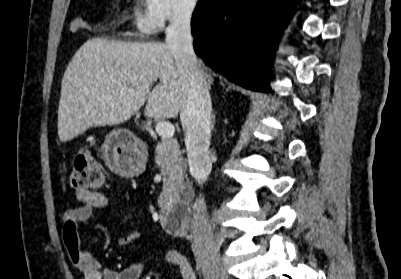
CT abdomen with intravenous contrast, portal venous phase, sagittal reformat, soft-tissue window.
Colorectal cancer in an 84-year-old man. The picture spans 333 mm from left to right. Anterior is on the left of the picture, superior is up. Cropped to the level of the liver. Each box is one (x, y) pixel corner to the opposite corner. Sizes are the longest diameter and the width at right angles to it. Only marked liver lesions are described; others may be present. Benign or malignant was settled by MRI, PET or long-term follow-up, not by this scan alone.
Liver: No focal lesion was marked in the liver shown. The liver measures about 95 HU.